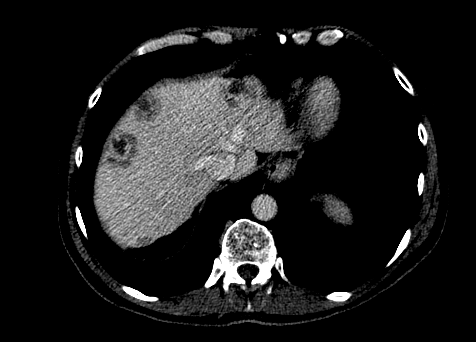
Abdominal CT, portal venous phase, three planes through one lesion, narrow liver window (level 100, width 160 HU).
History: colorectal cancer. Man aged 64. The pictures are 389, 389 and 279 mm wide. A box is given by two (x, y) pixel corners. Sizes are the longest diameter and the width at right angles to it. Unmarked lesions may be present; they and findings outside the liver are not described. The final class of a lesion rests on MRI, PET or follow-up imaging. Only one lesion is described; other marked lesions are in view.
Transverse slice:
Round heterogeneous focal lesion in the right hepatic lobe, about 29 x 27 mm. It measures mostly 40 to 90 HU, relative to about 110 HU in the background liver. It lies within (106, 134)-(137, 167).
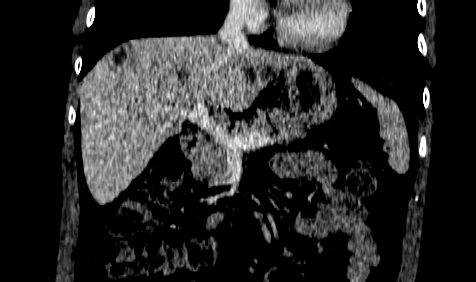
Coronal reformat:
29 x 21 mm. Position: (106, 42)-(137, 68).
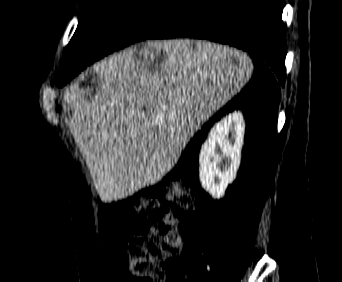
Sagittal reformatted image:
28 x 26 mm. Its bounding box is (134, 44)-(166, 68).
Impression: The lesion has a longest axial diameter of 32 mm over all slices and a craniocaudal extent of 22 mm; its volume is about 7.6 mL.
Outcome: MRI, PET or follow-up imaging showed it to be benign.